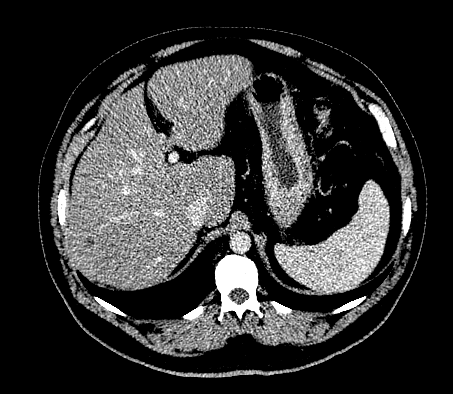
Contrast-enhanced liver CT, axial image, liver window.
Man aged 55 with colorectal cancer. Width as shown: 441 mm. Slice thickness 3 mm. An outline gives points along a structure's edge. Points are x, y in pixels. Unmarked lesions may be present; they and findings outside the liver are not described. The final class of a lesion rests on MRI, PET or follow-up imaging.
Findings: Hypoattenuating focal lesion in the right liver lobe, posteriorly, about 14 x 10 mm. Its attenuation is about 25 HU; the background liver is about 50 HU. Outline: (89, 234) (92, 235) (95, 243) (93, 247) (85, 244) (84, 241) (84, 239).
IMPRESSION: Hypoattenuating focal lesion in the right liver lobe, 14 mm on this slice.
Final class: Benign lesion.